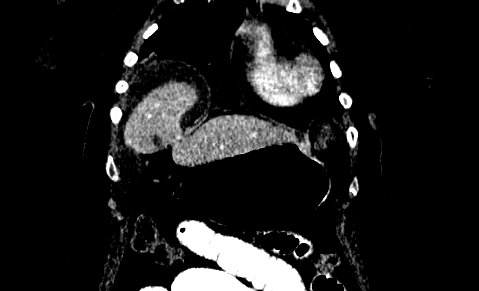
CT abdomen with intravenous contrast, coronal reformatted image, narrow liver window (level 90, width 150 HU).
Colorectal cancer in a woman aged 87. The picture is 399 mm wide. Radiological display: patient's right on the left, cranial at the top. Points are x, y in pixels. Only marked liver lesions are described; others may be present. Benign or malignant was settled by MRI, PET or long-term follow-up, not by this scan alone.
Findings: Hypoattenuating lesion in the liver, about 13 x 8 mm. It measures about 40 HU relative to about 95 HU in the background liver. Position: (158, 141).
Conclusion: Hypoattenuating lesion in the liver, 13 mm on this plane.
Result of further work-up: Benign lesion.